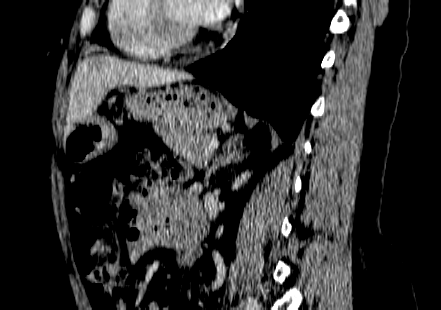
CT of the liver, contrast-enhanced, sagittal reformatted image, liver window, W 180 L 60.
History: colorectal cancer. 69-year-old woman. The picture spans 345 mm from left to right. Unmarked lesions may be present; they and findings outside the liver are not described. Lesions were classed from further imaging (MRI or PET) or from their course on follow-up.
- Findings: A mildly hypoattenuating lesion is seen in the left hepatic lobe; it measures about 1.6 x 1.3 cm on this plane.
- Appearance: Its attenuation is about 65 HU; the background liver is about 80 HU.
- Impression: Mildly hypoattenuating lesion in the left hepatic lobe, up to 1.6 cm here.
- Outcome: Malignant.